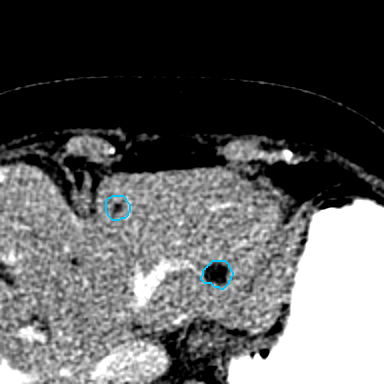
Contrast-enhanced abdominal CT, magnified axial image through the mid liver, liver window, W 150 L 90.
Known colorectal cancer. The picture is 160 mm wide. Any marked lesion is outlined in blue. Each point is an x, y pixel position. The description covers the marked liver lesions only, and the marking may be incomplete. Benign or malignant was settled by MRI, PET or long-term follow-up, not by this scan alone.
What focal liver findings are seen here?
Two focal liver lesions are marked on this slice. (1) Round markedly hypoattenuating focal lesion, 12 by 10 mm, in the left hepatic lobe, at (218, 273). (2) 7 mm hypoattenuating focal lesion in the left hepatic lobe, at (117, 207). Lesion 2 is too small to characterize.
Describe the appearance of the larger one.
Lesion 1 has about 85 HU lower attenuation than the background liver (15 versus 100 HU). It is well circumscribed.
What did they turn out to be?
Both proved benign.